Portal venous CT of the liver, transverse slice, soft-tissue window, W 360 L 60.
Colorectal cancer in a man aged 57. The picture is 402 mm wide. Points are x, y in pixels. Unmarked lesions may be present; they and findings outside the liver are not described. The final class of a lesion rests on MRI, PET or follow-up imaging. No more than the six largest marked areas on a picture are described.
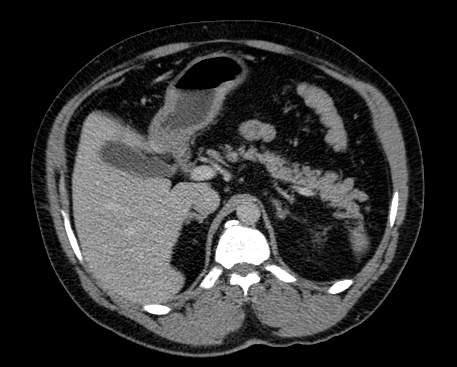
- Findings: No liver lesion was outlined on this slice.